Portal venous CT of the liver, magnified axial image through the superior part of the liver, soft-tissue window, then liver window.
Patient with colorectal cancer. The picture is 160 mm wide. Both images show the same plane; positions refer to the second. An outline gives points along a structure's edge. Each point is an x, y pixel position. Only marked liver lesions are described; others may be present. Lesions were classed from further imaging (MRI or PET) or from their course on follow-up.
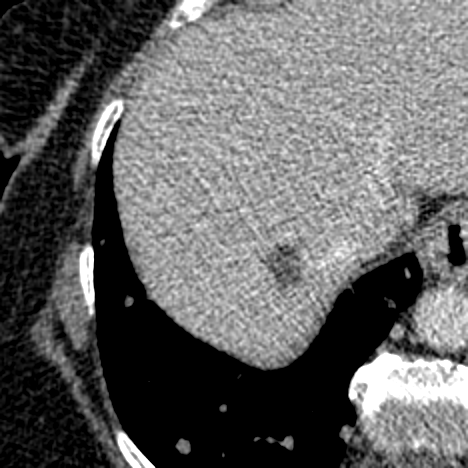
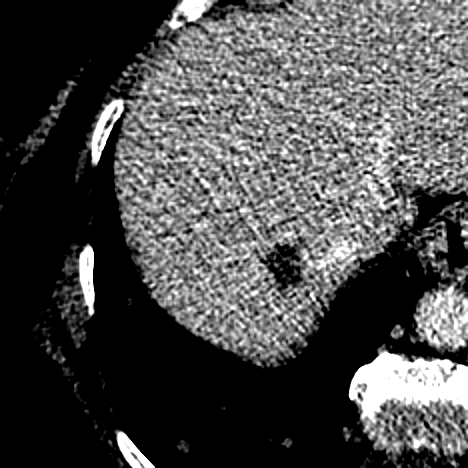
FINDINGS: A hypoattenuating lesion is seen in the right liver lobe; it measures about 1.6 x 1.2 cm on this slice. Its attenuation is about 10 HU; the background liver is about 95 HU. It is well defined. Its edge follows 278,244 293,244 303,256 303,269 297,283 285,289 278,289 274,285 274,278 268,271 268,254.
Conclusion: Hypoattenuating lesion in the right liver lobe, 1.6 cm on this slice.
Outcome: Benign.